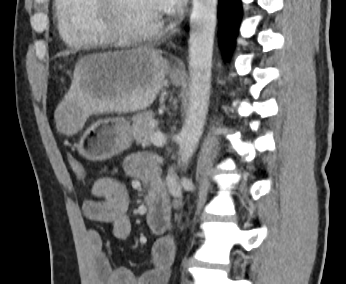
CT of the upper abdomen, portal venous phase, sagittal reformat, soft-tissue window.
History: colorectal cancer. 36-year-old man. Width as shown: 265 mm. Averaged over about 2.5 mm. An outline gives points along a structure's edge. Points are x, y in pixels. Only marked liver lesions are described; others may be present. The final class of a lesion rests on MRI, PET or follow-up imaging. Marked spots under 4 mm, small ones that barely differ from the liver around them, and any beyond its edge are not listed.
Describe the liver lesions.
This plane shows a hypoattenuating lesion of about 63 x 46 mm mostly in the left hepatic lobe, extending to the liver capsule.
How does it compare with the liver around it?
Its attenuation is about 35 HU; the adjacent liver is about 80 HU.
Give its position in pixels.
Its outline runs through 134,47 147,47 152,50 152,54 156,60 157,71 154,74 153,82 150,87 134,88 130,90 129,93 123,93 114,98 97,98 96,96 86,95 79,87 77,64 82,56 90,55 91,52 133,49.
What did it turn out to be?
MRI, PET or follow-up imaging showed it to be malignant.